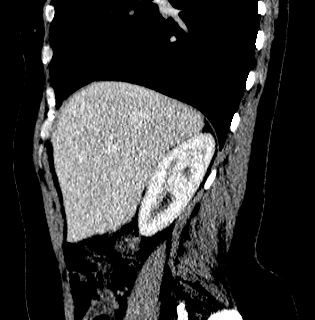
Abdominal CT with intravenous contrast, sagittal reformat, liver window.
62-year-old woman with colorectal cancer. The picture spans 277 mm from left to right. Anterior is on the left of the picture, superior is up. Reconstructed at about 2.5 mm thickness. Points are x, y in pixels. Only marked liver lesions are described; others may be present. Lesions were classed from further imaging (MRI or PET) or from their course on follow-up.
Findings: No liver lesion is outlined on this plane.